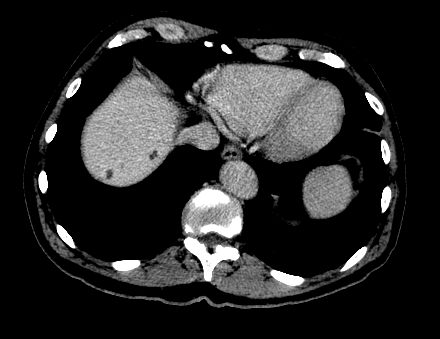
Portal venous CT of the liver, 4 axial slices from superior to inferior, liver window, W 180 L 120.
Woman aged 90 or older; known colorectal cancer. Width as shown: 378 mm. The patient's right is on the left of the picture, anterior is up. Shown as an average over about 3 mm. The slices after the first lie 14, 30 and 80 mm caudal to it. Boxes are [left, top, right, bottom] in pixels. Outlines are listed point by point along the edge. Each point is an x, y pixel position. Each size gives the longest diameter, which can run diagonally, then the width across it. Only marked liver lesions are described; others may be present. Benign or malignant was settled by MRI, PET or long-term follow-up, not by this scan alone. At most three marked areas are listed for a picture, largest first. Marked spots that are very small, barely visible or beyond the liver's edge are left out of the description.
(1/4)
This slice shows at least two marked liver lesions. (1) 11 x 8 mm hypoattenuating focal lesion in the right lobe, within [149, 150, 158, 161]. (2) 9 mm hypoattenuating lesion in the right liver lobe, within [105, 170, 113, 179]. Lesion 1 has about 60 HU lower attenuation than the background liver (90 versus 150 HU). It is well defined.
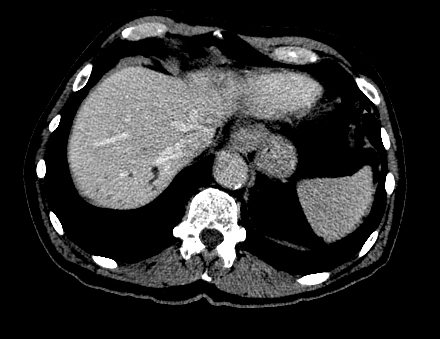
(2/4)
At least two marked liver lesions are seen on this slice. (1) Lobulated or irregular hypoattenuating focal lesion, 22 x 8 mm, in the right hepatic lobe, outline 155,166 158,167 158,176 154,178 151,182 151,184 152,185 153,184 156,189 152,190 151,188 152,185 147,184 147,180 154,175 152,172 152,169. (2) Hypoattenuating lesion, 6 x 3 mm, in the right lobe, outline 130,171 132,172 130,177 128,175. Lesion 2 is too small to characterize on this CT alone. Lesion 1 measures about 80 HU relative to about 145 HU in the background liver. It is well circumscribed.
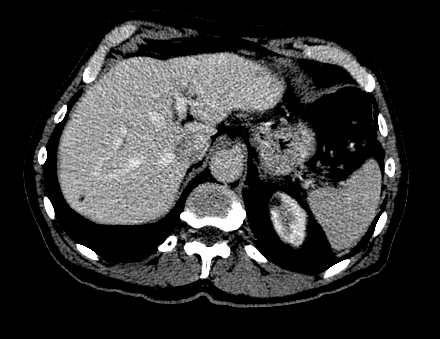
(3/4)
A hypoattenuating focal lesion is seen in the right lobe; it measures about 6 mm on this slice. It is under 1 cm, too small to characterize on CT. Its bounding box is [79, 195, 84, 201].
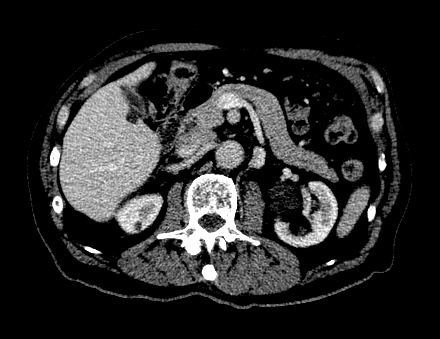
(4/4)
Hypoattenuating focal lesion in the right hepatic lobe, about 11 x 8 mm. It measures about 55 HU relative to about 150 HU in the background liver. Its margin is well defined. Its bounding box is [127, 113, 137, 124].
Summary: Six marked liver lesions are seen on these slices in the right lobe. Over all its slices, the largest spans 11 mm transverse, 23 mm anteroposterior and 18 mm craniocaudal, volume about 0.77 mL.
Outcome: MRI, PET or follow-up imaging showed all of them to be benign.